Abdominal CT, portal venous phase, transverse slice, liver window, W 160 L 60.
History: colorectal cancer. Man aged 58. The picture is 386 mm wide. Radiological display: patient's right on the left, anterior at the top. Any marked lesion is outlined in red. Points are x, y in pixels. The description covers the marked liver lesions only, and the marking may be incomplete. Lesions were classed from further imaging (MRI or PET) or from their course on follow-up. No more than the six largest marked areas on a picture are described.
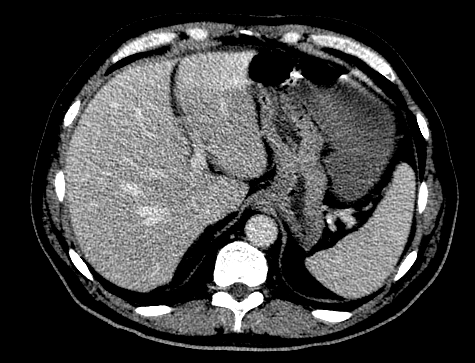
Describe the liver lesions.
No liver lesion is outlined on this slice.